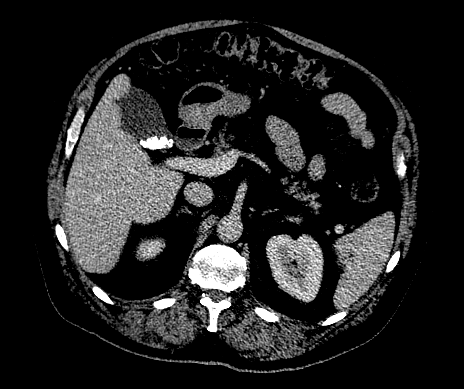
Liver CT, axial image, liver window.
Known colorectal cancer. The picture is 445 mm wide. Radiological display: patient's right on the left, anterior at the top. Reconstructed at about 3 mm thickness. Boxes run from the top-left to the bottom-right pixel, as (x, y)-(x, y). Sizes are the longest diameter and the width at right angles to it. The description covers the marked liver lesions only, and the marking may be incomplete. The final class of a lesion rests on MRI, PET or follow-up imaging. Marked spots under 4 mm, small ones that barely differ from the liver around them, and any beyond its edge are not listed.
Liver: No liver lesion was outlined on this slice.